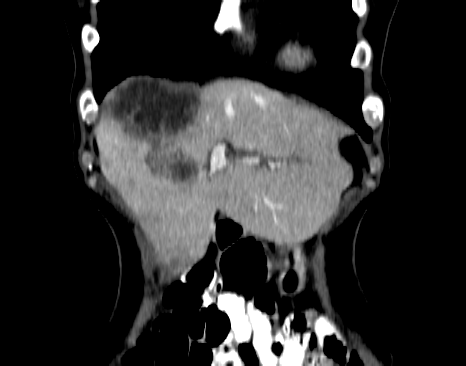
Liver CT with intravenous contrast, portal venous phase, coronal reformat, liver window, W 200 L 100.
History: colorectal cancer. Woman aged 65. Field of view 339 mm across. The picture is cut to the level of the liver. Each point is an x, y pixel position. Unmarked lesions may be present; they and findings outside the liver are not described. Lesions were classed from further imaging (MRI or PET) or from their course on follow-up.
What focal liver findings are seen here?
This plane shows two marked areas that are joined on neighboring planes. (1) Heterogeneous lesion, 66 by 56 mm, in the liver, extending to the liver capsule, at (160, 109). (2) 23 by 20 mm heterogeneous lesion in the liver, mostly 45 to 75 HU, at (183, 168).
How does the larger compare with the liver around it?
Part 1 measures mostly 30 to 60 HU, relative to about 105 HU in the background liver.
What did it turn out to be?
The lesion proved malignant.